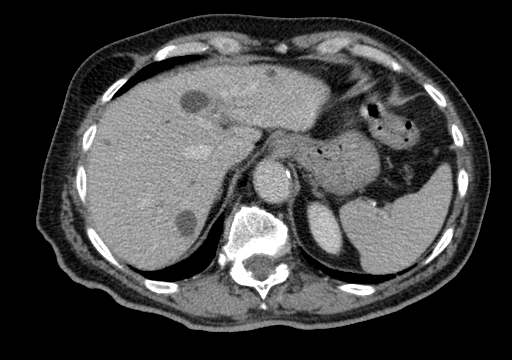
Liver CT, portal venous phase, axial, coronal and sagittal views through a lesion, abdominal window (level 50, width 350 HU).
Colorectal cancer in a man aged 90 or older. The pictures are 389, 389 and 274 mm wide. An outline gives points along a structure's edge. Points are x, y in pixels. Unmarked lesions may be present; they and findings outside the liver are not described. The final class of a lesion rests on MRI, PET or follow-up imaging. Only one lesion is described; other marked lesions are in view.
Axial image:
Oval markedly hypoattenuating lesion in the liver, about 2.5 x 1.9 cm. Its attenuation is about 5 HU; the background liver is about 90 HU. It is well defined. Outline: 190,89 192,91 194,89 199,89 201,92 203,91 204,93 206,93 205,95 208,98 211,98 208,101 209,103 207,106 196,113 186,113 179,102 179,97.
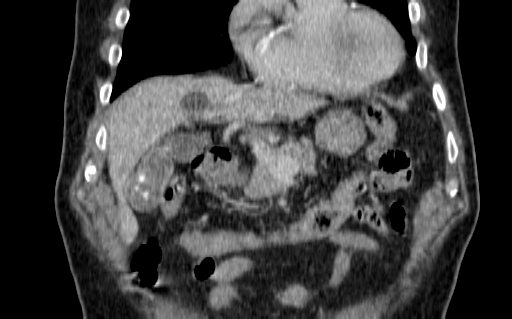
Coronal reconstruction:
2.3 x 1.6 cm. Outline: 187,92 205,92 207,99 209,100 209,107 203,107 202,110 198,110 197,112 187,112 186,110 184,110 183,105 179,103 181,95 186,95.
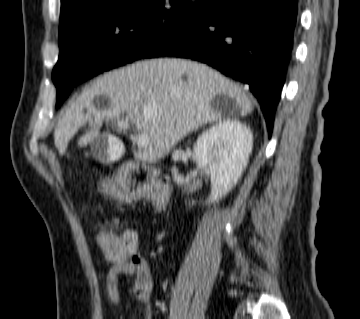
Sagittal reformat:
1.6 x 1.3 cm. Outline: 93,95 110,95 112,104 110,104 109,107 106,107 105,110 95,110 98,105 92,104.
Summary: Over all slices, the lesion is 2.5 x 2.0 x 1.6 cm in extent (transverse x anteroposterior x craniocaudal), about 3.6 mL.
Final classification: It proved benign.